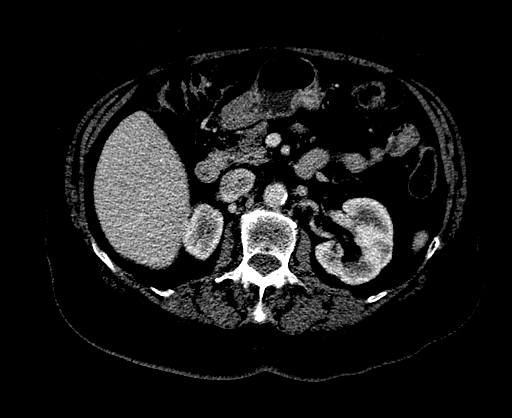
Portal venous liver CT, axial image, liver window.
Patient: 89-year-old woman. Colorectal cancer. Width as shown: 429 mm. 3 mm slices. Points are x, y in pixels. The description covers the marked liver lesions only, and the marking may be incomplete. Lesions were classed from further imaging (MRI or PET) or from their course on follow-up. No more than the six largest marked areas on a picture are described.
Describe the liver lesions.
No liver lesion is outlined on this slice. The liver measures about 95 HU.